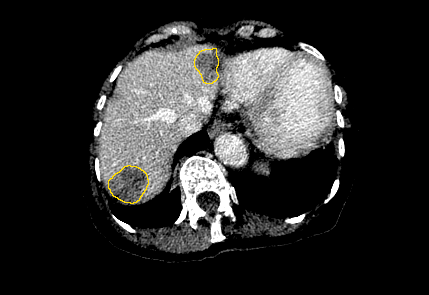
CT abdomen with intravenous contrast, portal venous phase, axial slice, liver window, W 160 L 80.
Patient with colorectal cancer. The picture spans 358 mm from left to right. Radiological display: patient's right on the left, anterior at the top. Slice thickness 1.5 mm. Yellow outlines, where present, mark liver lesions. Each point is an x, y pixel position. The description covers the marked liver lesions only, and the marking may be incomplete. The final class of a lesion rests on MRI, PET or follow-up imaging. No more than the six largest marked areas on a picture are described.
Liver: Two focal liver lesions are marked on this slice. (1) Round hypoattenuating mass, 33 x 31 mm, in the right lobe, at (128, 185). (2) Oval hypoattenuating lesion, 29 x 22 mm, about 70 HU, in the left liver lobe, at (206, 62). Lesion 1's attenuation is about 55 HU; the background liver is about 100 HU.
Impression: Two liver lesions, one in each lobe, the larger 33 mm on this slice.
Result of further work-up: Both were malignant.